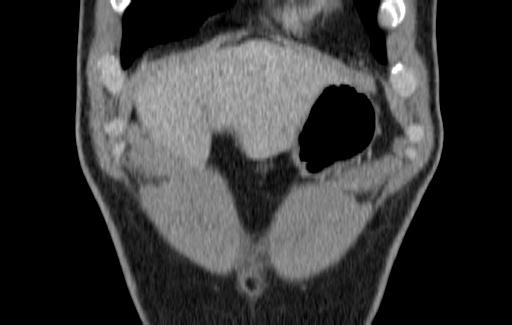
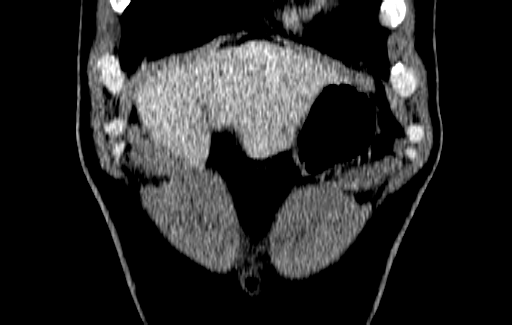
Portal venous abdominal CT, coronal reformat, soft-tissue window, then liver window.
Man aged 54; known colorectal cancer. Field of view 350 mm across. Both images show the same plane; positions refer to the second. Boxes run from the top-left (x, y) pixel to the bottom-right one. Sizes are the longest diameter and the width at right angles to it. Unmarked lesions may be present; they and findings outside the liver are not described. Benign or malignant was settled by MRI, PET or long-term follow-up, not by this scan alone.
Hypoattenuating lesion in the left hepatic lobe, about 12 x 9 mm. It has about 30 HU lower attenuation than the background liver (60 versus 90 HU). Location on the image: (195, 102) to (213, 113). It proved benign.